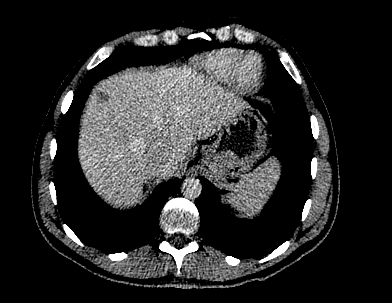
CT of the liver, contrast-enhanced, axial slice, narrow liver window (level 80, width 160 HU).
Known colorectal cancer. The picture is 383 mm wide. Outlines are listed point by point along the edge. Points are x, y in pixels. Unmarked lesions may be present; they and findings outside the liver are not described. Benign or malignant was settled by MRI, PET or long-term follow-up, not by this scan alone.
Description: A rounded hypoattenuating lesion is seen in the liver; it measures about 1.4 x 1.3 cm on this slice. Its attenuation is about 60 HU; the background liver is about 90 HU. Its edge follows (100, 89) (104, 89) (107, 91) (109, 98) (106, 101) (103, 102) (98, 102) (97, 101) (96, 95) (97, 92).
Summary: Rounded hypoattenuating lesion in the liver, up to 1.4 cm here.
Outcome: On further imaging or long-term follow-up, it proved malignant.